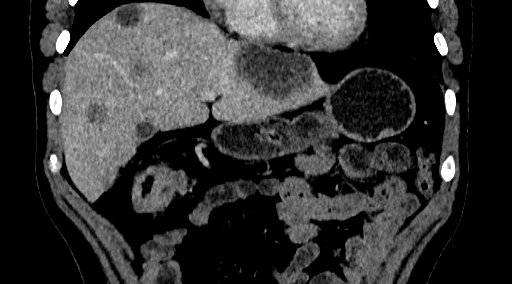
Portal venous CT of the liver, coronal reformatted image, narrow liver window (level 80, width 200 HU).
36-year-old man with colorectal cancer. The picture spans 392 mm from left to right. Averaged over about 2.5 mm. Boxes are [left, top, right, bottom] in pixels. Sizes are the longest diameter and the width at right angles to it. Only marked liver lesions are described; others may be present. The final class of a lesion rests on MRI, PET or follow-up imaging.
Findings: This plane shows five marked liver lesions. (1) 6.4 x 4.5 cm hypoattenuating mass in the left lobe, within [235, 41, 314, 98]. (2) 2.1 x 1.9 cm round hypoattenuating focal lesion in the right hepatic lobe, subcapsular, about 30 HU, within [116, 3, 143, 26]. (3) 1.6 x 1.5 cm round hypoattenuating focal lesion in the right liver lobe, about 60 HU, within [88, 103, 107, 121]. (4) 1.4 x 1.0 cm mildly hypoattenuating focal lesion in the right hepatic lobe, about 65 HU, with the plane passing through its posterior margin, within [100, 168, 114, 182]. (5) Ovoid hypoattenuating focal lesion, 1.3 x 1.0 cm, about 60 HU, in the right hepatic lobe, within [132, 60, 147, 74]. Lesion 1 measures about 30 HU relative to about 85 HU in the background liver.
Summary: Five liver lesions in both lobes, the largest 6.4 cm on this plane. All are hypoattenuating to the liver.
Final class: All of them were malignant.